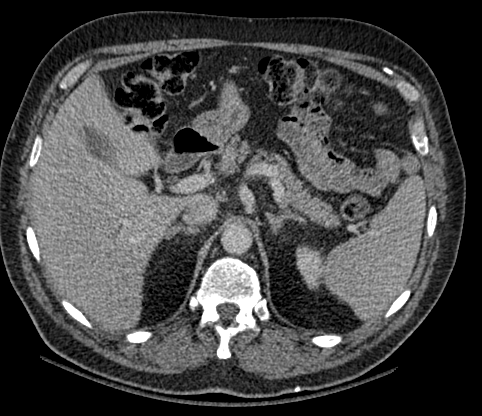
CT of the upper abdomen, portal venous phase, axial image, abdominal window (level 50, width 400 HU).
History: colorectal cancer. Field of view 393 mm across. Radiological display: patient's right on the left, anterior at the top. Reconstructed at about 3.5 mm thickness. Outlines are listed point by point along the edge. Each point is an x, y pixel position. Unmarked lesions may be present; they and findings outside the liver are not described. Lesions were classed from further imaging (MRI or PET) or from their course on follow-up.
- Findings: No focal lesion was marked in the liver shown.